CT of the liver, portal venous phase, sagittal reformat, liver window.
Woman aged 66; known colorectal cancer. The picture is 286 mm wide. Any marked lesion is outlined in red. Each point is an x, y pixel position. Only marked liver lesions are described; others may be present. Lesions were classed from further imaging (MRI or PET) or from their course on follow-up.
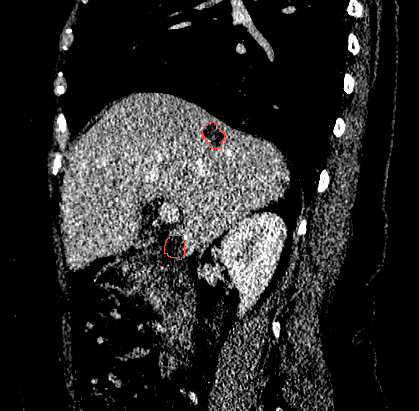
This plane shows two marked liver lesions. (1) 16 x 14 mm round hypoattenuating lesion in the liver, subcapsular, at (174, 247). (2) Hypoattenuating lesion, 18 x 12 mm, about 25 HU, in the right lobe, at (211, 133). Lesion 1 measures about 10 HU relative to about 95 HU in the background liver. On further imaging or long-term follow-up, both proved benign.